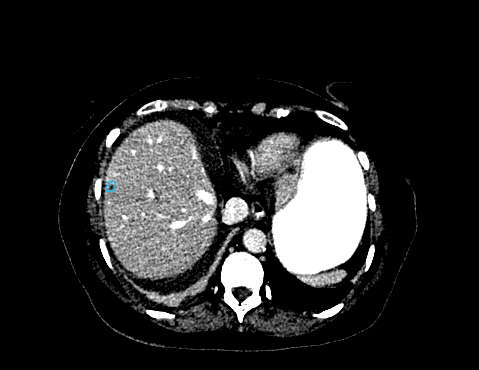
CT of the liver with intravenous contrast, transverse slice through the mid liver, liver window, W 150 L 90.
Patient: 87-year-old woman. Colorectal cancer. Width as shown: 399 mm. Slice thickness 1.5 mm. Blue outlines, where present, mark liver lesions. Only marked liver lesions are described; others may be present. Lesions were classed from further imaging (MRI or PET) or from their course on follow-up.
There is a hypoattenuating lesion in the right liver lobe, measuring about 0.6 x 0.4 cm. It is too small to characterize on this CT alone. On further imaging or long-term follow-up, it proved benign.